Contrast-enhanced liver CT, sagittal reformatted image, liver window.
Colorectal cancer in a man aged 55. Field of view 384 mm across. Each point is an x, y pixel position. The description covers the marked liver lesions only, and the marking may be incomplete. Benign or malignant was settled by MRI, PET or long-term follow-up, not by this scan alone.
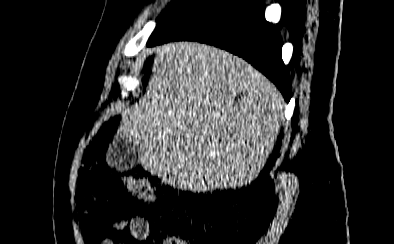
{"findings": "This plane shows a markedly hypoattenuating focal lesion of about 15 by 9 mm in the right hepatic lobe, posteriorly.", "appearance": "It measures about 10 HU relative to about 55 HU in the background liver.", "position": "It lies at (239, 96).", "impression": "Markedly hypoattenuating focal lesion of 15 mm in the right hepatic lobe.", "outcome": "Benign lesion."}